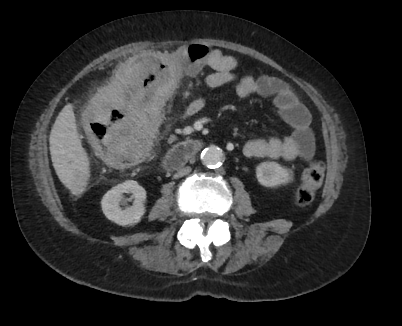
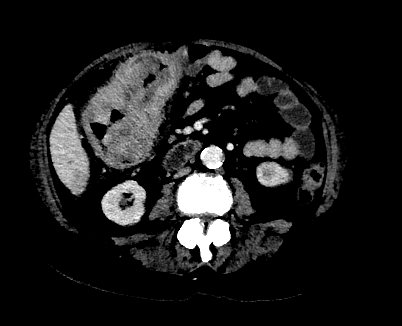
Portal venous abdominal CT, axial image, shown in an abdominal window and a narrow liver window.
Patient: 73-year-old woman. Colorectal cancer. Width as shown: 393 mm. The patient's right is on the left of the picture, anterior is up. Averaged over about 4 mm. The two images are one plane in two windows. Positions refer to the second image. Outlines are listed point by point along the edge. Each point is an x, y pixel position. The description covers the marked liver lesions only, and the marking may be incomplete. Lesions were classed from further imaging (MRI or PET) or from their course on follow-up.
- Findings: There is an oval mildly hypoattenuating lesion in the right lobe, subcapsular, measuring about 2.0 x 1.5 cm.
- Appearance: Its attenuation is about 70 HU; the background liver is about 90 HU.
- Position: Its outline runs through 78,172 81,172 88,177 84,189 75,191 73,190 72,186 73,185 73,178 74,175.
- Impression: Oval mildly hypoattenuating lesion of 2.0 cm in the right lobe.
- Outcome: On further imaging or long-term follow-up, it proved benign.